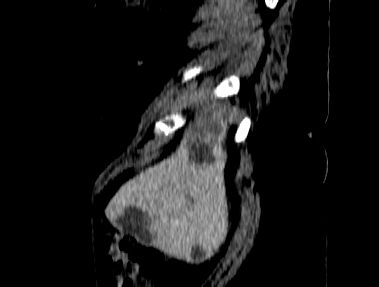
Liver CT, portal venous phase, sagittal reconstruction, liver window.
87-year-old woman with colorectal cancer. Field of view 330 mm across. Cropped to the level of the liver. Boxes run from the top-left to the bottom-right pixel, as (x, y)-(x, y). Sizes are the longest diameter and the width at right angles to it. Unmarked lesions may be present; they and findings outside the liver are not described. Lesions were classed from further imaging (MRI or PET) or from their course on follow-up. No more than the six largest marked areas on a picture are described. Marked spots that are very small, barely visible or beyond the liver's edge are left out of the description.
- Findings: At least four marked liver lesions are seen on this plane. (1) 4.5 x 3.3 cm hypoattenuating mass in the right liver lobe, subcapsular, within (114, 204)-(156, 245). (2) Hypoattenuating lesion, 3.5 x 2.8 cm, in the right liver lobe, within (186, 129)-(219, 167). (3) Hypoattenuating focal lesion, 1.6 x 1.3 cm, in the right lobe, within (190, 243)-(206, 261). (4) Hypoattenuating lesion, 1.1 x 0.7 cm, in the right liver lobe, within (187, 193)-(195, 203).
- Appearance: Lesion 1 has about 50 HU lower attenuation than the background liver (25 versus 75 HU).
- Impression: Multiple liver lesions in the right lobe, up to 4.5 cm here. All are hypoattenuating to the liver.
- Outcome: MRI, PET or follow-up imaging showed all of them to be malignant.